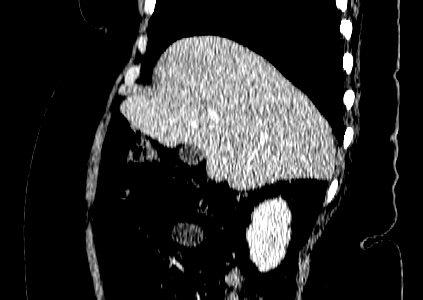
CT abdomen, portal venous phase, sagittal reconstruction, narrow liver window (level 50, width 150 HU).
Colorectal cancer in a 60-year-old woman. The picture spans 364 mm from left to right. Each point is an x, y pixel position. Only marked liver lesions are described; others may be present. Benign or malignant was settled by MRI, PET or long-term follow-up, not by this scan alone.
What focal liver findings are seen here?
No focal lesion was marked in the liver shown. The liver measures about 80 HU.